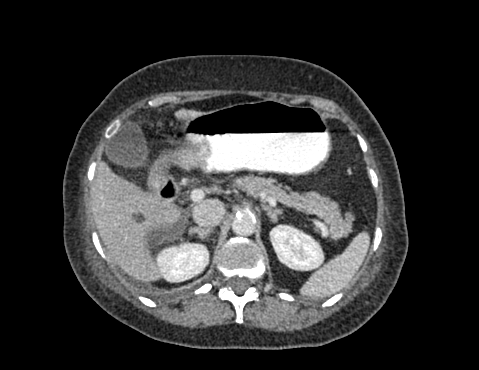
Abdominal CT with intravenous contrast, axial, coronal and sagittal views through a lesion, soft-tissue window, W 400 L 40.
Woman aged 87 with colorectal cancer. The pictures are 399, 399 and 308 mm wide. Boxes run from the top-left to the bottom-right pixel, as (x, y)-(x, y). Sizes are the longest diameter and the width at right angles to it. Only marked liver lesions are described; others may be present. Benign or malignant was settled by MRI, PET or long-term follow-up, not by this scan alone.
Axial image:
An ovoid hypoattenuating focal lesion is seen in the right lobe, inferiorly; it measures about 15 by 10 mm on this slice. It has about 85 HU lower attenuation than the background liver (5 versus 90 HU). It is well circumscribed. It lies within (130, 209)-(145, 223).
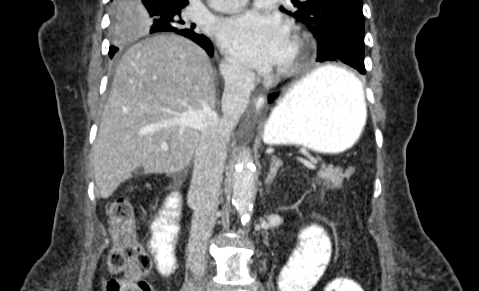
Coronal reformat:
12 by 8 mm. Location on the image: (132, 166)-(144, 175).
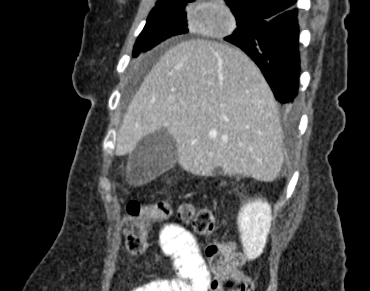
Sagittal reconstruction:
11 by 9 mm. Position: (211, 166)-(223, 175).
Impression: The lesion has a longest axial diameter of 15 mm over all slices and a craniocaudal extent of 8 mm; its volume is about 0.64 mL.
Result of further work-up: Benign.